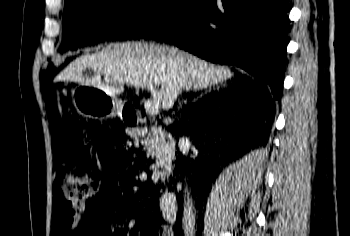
CT of the upper abdomen, sagittal reconstruction, liver window, W 180 L 40.
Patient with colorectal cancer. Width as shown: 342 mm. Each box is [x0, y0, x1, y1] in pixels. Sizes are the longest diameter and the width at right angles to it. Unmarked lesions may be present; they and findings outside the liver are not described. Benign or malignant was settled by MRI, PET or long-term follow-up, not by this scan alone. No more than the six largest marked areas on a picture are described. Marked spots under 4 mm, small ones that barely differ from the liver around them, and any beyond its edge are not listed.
Findings: This plane shows at least four marked liver lesions. (1) Markedly hypoattenuating lesion, 1.8 x 1.3 cm, in the liver, with the plane passing through its right margin, within [80, 66, 98, 79]. (2) Hypoattenuating lesion, 0.9 cm, in the liver, within [154, 82, 161, 89]. (3) Hypoattenuating lesion, 0.7 cm, in the liver, within [165, 49, 170, 54]. (4) 0.5 cm hypoattenuating focal lesion in the liver, within [110, 45, 114, 48]. Lesions 2, 3 and 4 are too small to characterize. Lesion 1 measures about 10 HU relative to about 70 HU in the background liver. It is well defined.
Summary: Multiple liver lesions, up to 1.8 cm here. All are hypoattenuating to the liver.
Outcome: All of them were classed as benign on MRI, PET or follow-up.